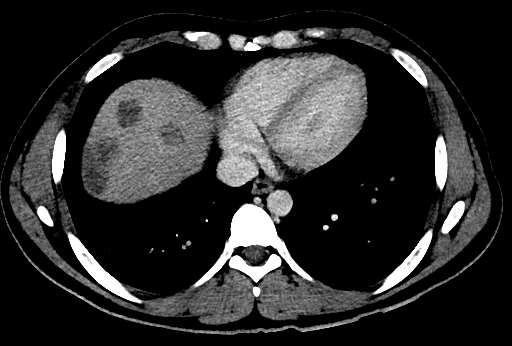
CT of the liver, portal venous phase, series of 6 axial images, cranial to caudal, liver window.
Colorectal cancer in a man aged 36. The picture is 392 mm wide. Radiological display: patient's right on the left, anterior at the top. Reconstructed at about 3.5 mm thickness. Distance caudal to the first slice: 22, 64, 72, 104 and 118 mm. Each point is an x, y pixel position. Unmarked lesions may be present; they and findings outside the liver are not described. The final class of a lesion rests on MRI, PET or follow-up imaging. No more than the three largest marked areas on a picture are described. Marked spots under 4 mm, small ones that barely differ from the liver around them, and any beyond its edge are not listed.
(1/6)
This slice shows at least three marked liver lesions. (1) Heterogeneous lesion, 50 x 33 mm, in the right hepatic lobe, subcapsular, at (97, 155). (2) Hypoattenuating lesion, 21 x 17 mm, about 35 HU, in the right lobe, anteriorly, at (129, 113). (3) Rounded hypoattenuating focal lesion, 15 x 13 mm, about 50 HU, in the right hepatic lobe, at (170, 134). Lesion 1 measures mostly 25 to 50 HU, relative to about 75 HU in the background liver.
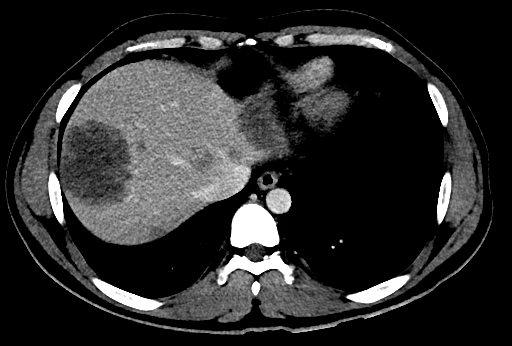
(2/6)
Six marked liver lesions are seen on this slice. (1) 68 x 59 mm rounded heterogeneous lesion in the right lobe, extending to the liver capsule, at (93, 167). (2) Hypoattenuating lesion, 53 x 46 mm, about 35 HU, in the liver, extending to the liver capsule, at (259, 121). (3) Hypoattenuating lesion, 15 x 8 mm, about 60 HU, in the liver, with the slice passing through its inferior margin, at (202, 163). Most of lesion 1 measures between 20 and 40 HU, relative to about 85 HU in the background liver.
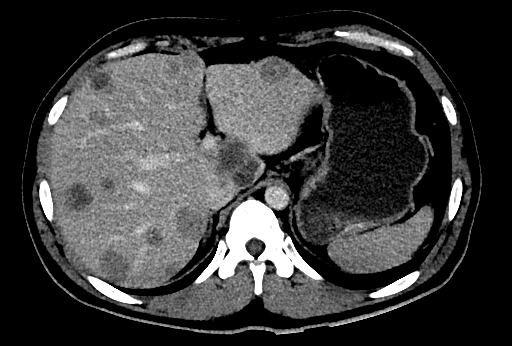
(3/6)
This slice shows at least 11 marked areas in the liver. Some of them are parts of one outlined lesion. (1) Hypoattenuating lesion, 36 x 31 mm, in the liver, at (233, 161). (2) 28 x 23 mm hypoattenuating lesion in the right hepatic lobe, posteriorly, about 60 HU, at (113, 266). (3) 22 x 17 mm hypoattenuating lesion in the liver, about 65 HU, at (189, 223). Area 1's attenuation is about 40 HU; the background liver is about 90 HU.
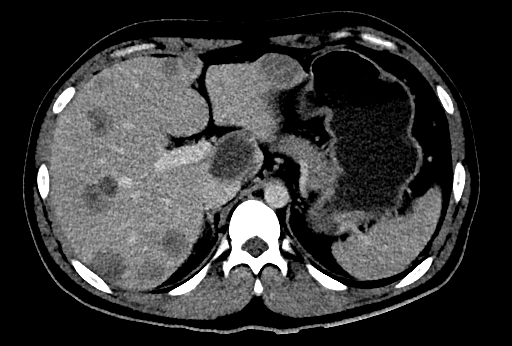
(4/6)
This slice shows at least seven marked areas in the liver. Areas 2 and 3 are parts of one outlined lesion. (1) Hypoattenuating mass, 39 x 32 mm, in the liver, at (237, 159). (2) 28 x 27 mm round hypoattenuating lesion in the right liver lobe, posteriorly, about 55 HU, at (110, 266). (3) Heterogeneous mass lesion, 32 x 22 mm, mostly 40 to 60 HU, in the right hepatic lobe, at (93, 196). Area 1's attenuation is about 30 HU; the background liver is about 85 HU.
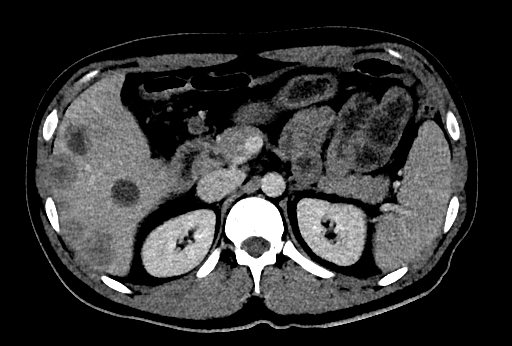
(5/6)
Six marked areas are seen in the liver on this slice. Some of them join outside this slice. (1) 48 x 28 mm hypoattenuating lesion in the right hepatic lobe, posteriorly, at (98, 249). (2) Hypoattenuating focal lesion, 29 x 24 mm, about 60 HU, in the right lobe, at (63, 171). (3) 27 x 22 mm heterogeneous lesion in the right hepatic lobe, mostly 25 to 55 HU, at (78, 137). Area 1's attenuation is about 60 HU; the background liver is about 85 HU.
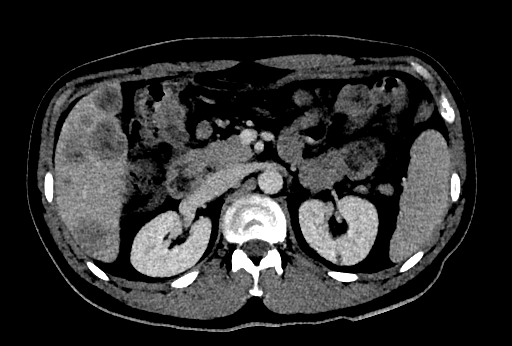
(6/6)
This slice shows at least six marked areas in the liver. Areas 1 and 2 join outside this slice. (1) 32 x 26 mm hypoattenuating mass in the right lobe, at (105, 140). (2) Hypoattenuating lesion, 29 x 27 mm, about 60 HU, in the right liver lobe, posteriorly, at (91, 237). (3) Hypoattenuating lesion, 22 x 21 mm, about 45 HU, in the right hepatic lobe, anteriorly, subcapsular, at (107, 99). Area 1 measures about 50 HU relative to about 80 HU in the background liver.
IMPRESSION: Disseminated liver lesions, more than 15 in both lobes. The largest has a longest axial diameter of 98 mm over all slices and a craniocaudal extent of 142 mm; its volume is about 210 mL.
Outcome: All of them were malignant.